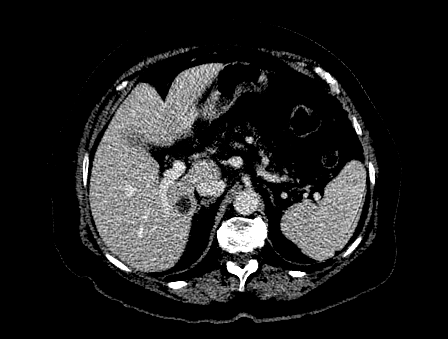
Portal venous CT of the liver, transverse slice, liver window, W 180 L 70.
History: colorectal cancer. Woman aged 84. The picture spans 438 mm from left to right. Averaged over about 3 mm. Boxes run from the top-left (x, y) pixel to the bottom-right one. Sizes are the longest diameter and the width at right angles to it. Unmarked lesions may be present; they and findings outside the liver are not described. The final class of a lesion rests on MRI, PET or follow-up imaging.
There is a rounded markedly hypoattenuating lesion in the right liver lobe, measuring about 17 x 14 mm. Its attenuation is about 10 HU; the background liver is about 80 HU. It is well defined. Position: (177, 196) to (191, 212). It proved to be benign.